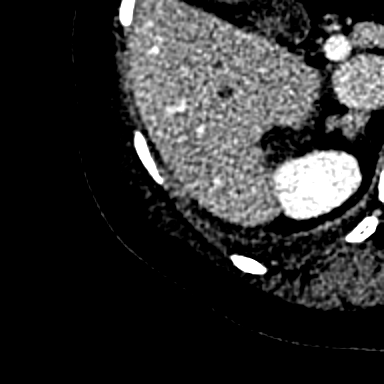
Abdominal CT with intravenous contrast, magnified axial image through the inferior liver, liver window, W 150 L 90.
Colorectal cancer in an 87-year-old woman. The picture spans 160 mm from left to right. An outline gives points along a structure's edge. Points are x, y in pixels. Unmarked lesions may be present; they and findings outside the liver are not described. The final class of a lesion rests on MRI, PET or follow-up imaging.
Description: Two marked liver lesions are seen on this slice. (1) Hypoattenuating lesion, 20 x 17 mm, in the right lobe, in its inferior part, posteriorly, outline (272, 124) (293, 124) (301, 138) (301, 151) (292, 155) (285, 165) (268, 169) (260, 161) (260, 136) (264, 128). (2) 9 mm hypoattenuating lesion in the right lobe, inferiorly, outline (224, 82) (231, 82) (235, 86) (235, 97) (227, 101) (216, 97) (216, 88). Lesion 1 has about 80 HU lower attenuation than the background liver (15 versus 95 HU). Its margin is well defined.
Summary: Two liver lesions in the right lobe, the larger 20 mm on this slice.
Final classification: Both were benign.